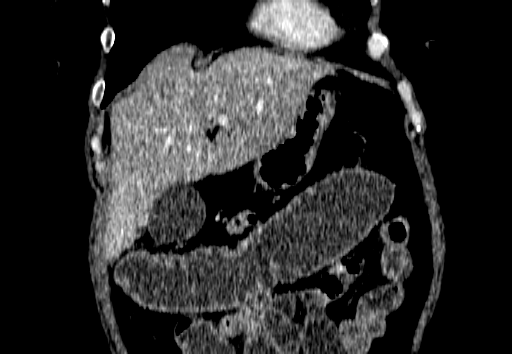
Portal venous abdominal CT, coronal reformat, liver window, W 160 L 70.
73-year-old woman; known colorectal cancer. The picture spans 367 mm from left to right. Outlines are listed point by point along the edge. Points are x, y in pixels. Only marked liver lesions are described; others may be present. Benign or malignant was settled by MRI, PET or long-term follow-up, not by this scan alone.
Findings: There is a hypoattenuating lesion in the liver, subcapsular, measuring about 9 by 6 mm. It is under 1 cm, too small to characterize on CT. Outline: 141,226 146,226 147,231 145,233 136,233 137,229 140,229.
IMPRESSION: Hypoattenuating lesion in the liver, 9 mm on this plane.
Outcome: On further imaging or long-term follow-up, it proved benign.